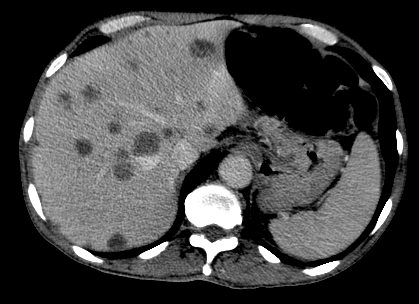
Liver CT, portal venous phase, axial image, narrow liver window (level 80, width 200 HU).
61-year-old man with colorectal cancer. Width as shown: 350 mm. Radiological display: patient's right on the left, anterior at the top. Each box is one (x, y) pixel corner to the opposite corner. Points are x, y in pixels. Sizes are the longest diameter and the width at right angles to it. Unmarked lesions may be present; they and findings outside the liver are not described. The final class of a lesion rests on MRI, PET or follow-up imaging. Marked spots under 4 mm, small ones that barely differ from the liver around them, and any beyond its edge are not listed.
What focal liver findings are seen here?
This slice shows at least 11 marked liver lesions.
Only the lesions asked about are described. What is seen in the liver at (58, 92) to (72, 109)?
Oval hypoattenuating lesion in the right liver lobe, about 1.6 x 1.1 cm. Its attenuation is about 55 HU; the background liver is about 90 HU. It proved malignant.
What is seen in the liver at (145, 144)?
Hypoattenuating lesion mostly in the right hepatic lobe, about 5.0 x 2.5 cm. Its attenuation is about 45 HU; the background liver is about 90 HU. It proved to be malignant.
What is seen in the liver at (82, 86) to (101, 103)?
Hypoattenuating lesion in the right liver lobe, about 1.7 x 1.5 cm. Its attenuation is about 50 HU; the background liver is about 90 HU. It proved malignant.